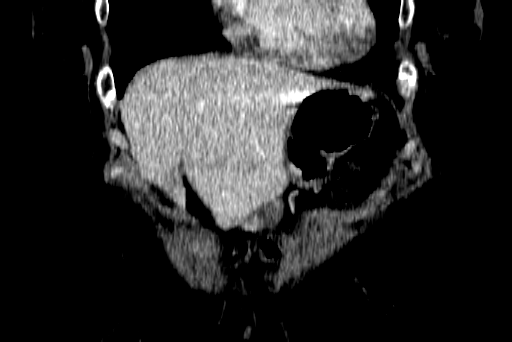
Liver CT, portal venous phase, coronal reformatted image, liver window.
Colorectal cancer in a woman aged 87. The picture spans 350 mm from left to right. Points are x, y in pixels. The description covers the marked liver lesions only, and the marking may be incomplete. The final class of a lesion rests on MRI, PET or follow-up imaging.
Liver: Mildly hypoattenuating lesion in the liver, about 12 by 11 mm. Its attenuation is about 80 HU; the background liver is about 100 HU. Location on the image: (170, 178).
Impression: Mildly hypoattenuating lesion in the liver, up to 12 mm here.
Final classification: Benign.